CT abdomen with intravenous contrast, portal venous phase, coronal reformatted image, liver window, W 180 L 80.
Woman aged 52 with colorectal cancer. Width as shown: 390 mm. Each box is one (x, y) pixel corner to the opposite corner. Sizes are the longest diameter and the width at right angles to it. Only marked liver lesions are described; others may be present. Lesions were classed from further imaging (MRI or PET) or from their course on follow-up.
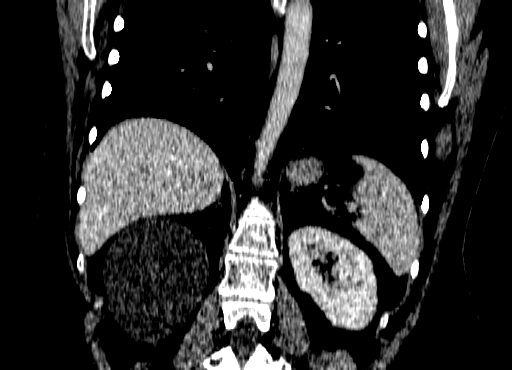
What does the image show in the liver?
A hypoattenuating lesion is seen in the liver; it measures about 11 by 8 mm on this plane.
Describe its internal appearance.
It has about 40 HU lower attenuation than the background liver (60 versus 100 HU).
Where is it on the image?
It lies within (202, 181) to (215, 191).
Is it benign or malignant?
It was classed as malignant on MRI, PET or follow-up.